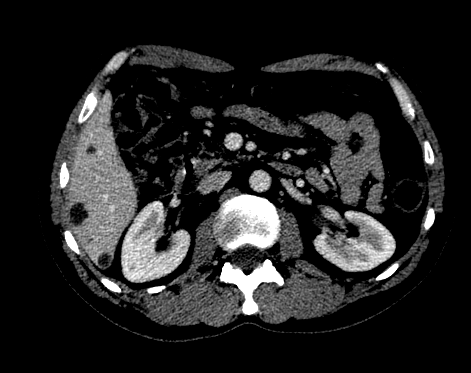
CT of the liver with intravenous contrast, portal venous phase, three planes through one lesion, narrow liver window (level 90, width 180 HU).
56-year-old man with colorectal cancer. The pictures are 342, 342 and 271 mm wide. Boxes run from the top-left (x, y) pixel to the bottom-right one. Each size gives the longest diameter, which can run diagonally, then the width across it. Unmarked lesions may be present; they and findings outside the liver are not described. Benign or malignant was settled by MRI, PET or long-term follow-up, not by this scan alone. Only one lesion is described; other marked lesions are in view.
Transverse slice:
There is a markedly hypoattenuating lesion in the right hepatic lobe, in its inferior part, measuring about 1.7 x 1.4 cm. It has about 85 HU lower attenuation than the background liver (10 versus 95 HU). Its margin is well defined. Location on the image: (69, 203) to (87, 225).
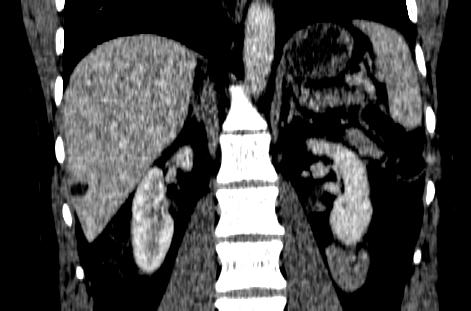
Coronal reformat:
1.5 x 1.3 cm. Its bounding box is (69, 179) to (88, 197).
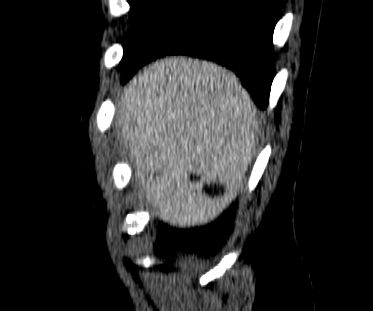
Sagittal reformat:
1.8 x 1.3 cm. Location on the image: (203, 182) to (225, 197).
Summary: Across all its slices, the lesion extends 1.5 cm transverse, 1.7 cm anteroposterior and 1.4 cm craniocaudal, with a volume of about 1.6 mL.
Outcome: It proved benign.